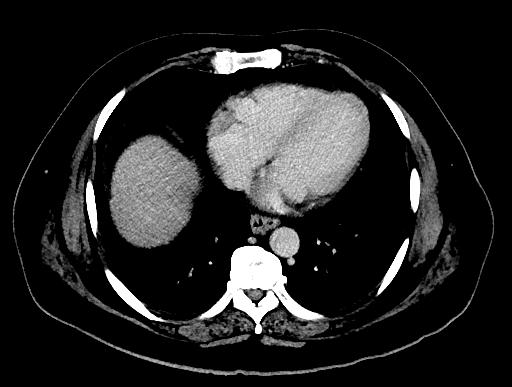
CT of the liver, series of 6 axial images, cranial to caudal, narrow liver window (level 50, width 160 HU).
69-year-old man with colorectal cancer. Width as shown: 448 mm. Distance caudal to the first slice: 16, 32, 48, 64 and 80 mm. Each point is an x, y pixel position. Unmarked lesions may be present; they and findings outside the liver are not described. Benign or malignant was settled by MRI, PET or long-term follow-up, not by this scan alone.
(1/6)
No focal lesion was marked in the liver shown.
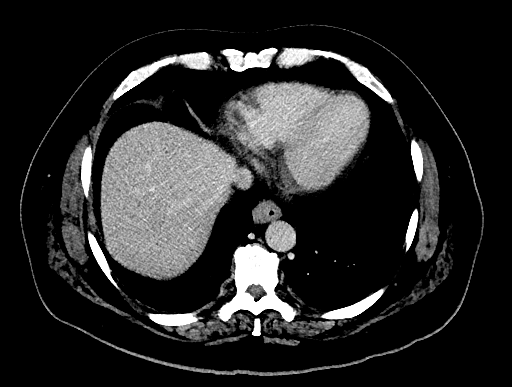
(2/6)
No focal liver lesion is marked on this slice.
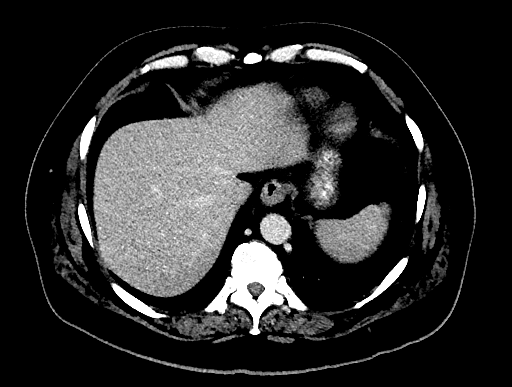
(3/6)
No liver lesion is outlined on this slice.
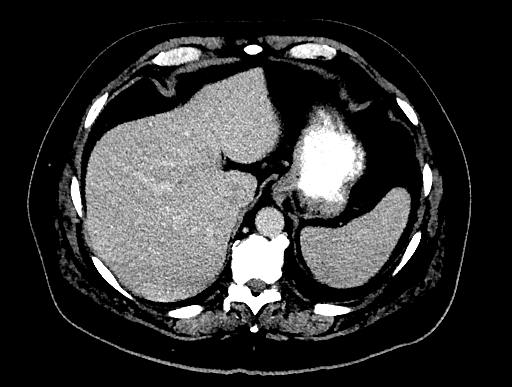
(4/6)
No liver lesion was outlined on this slice.
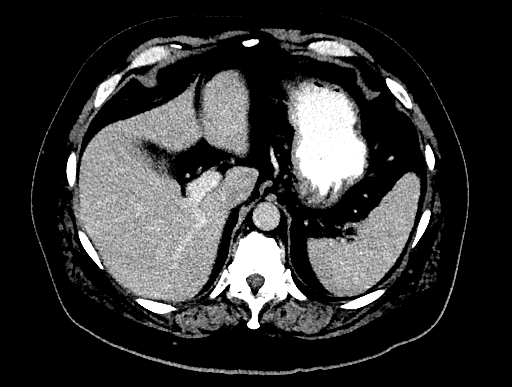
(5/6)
No liver lesion was outlined on this slice.
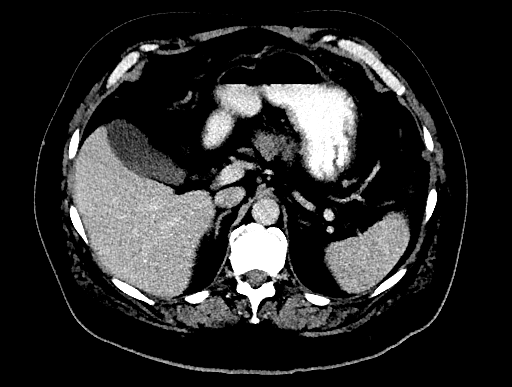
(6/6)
No liver lesion is outlined on this slice.
Summary: No liver lesion was marked on any slice.